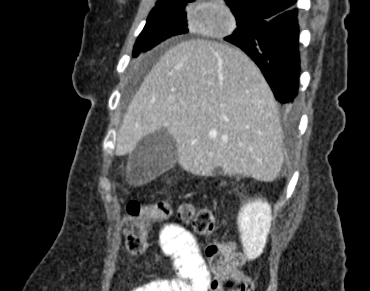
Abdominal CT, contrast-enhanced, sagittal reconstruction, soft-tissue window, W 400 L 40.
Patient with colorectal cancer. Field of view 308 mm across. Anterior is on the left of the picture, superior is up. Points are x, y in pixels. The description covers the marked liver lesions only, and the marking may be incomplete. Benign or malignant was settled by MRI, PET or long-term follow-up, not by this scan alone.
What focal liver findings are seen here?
There is a markedly hypoattenuating lesion in the right liver lobe, inferiorly, subcapsular, measuring about 11 by 9 mm.
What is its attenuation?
It has about 90 HU lower attenuation than the background liver (5 versus 95 HU). It is well defined.
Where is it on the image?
Position: (217, 170).
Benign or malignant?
MRI, PET or follow-up imaging showed it to be benign.